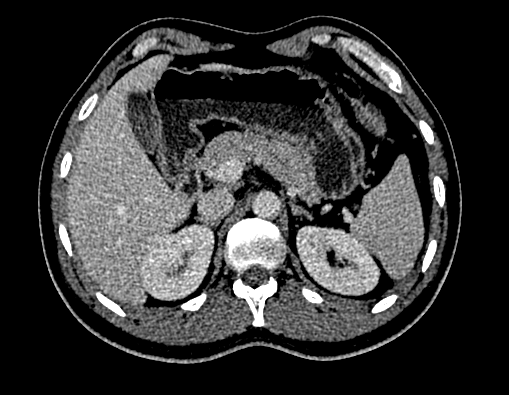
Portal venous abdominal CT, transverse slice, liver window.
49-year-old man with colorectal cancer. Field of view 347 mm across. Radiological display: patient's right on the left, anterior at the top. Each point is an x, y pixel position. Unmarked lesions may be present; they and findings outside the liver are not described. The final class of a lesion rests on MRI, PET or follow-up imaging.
Findings: No focal lesion was marked in the liver shown.